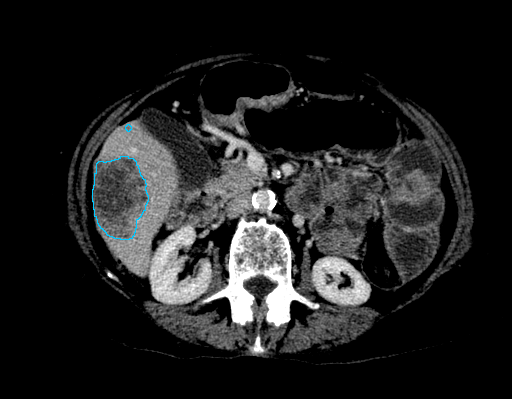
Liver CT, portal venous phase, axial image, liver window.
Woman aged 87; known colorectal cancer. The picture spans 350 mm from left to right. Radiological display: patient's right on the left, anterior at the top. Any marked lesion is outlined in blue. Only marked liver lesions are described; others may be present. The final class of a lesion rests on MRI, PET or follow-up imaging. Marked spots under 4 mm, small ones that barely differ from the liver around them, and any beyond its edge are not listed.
An ovoid heterogeneous lesion is seen in the right hepatic lobe, extending to the liver capsule; it measures about 56 x 41 mm on this slice. Its attenuation varies from about 25 to 65 HU, relative to about 95 HU in the background liver. On further imaging or long-term follow-up, it proved malignant.